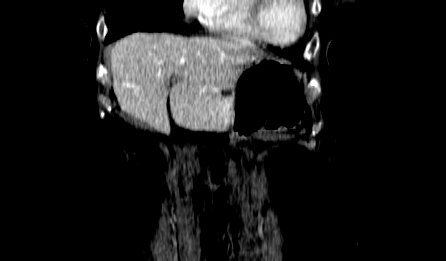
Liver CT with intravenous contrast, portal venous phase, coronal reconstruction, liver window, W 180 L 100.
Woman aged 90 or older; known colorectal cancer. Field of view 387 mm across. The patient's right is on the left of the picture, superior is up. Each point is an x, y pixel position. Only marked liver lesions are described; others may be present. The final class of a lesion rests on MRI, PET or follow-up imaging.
- Findings: A hypoattenuating focal lesion is seen in the left hepatic lobe; it measures about 11 x 8 mm on this plane.
- Appearance: Its attenuation is about 40 HU; the background liver is about 120 HU. Its margin is well defined.
- Position: It lies at (225, 92).
- Impression: Hypoattenuating focal lesion of 11 mm in the left hepatic lobe.
- Outcome: MRI, PET or follow-up imaging showed it to be benign.